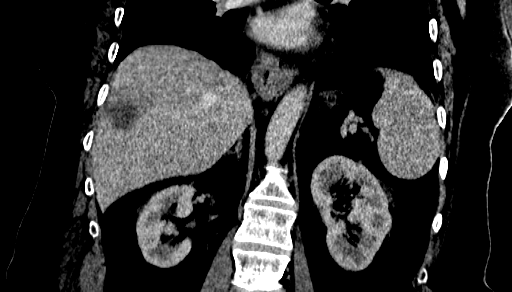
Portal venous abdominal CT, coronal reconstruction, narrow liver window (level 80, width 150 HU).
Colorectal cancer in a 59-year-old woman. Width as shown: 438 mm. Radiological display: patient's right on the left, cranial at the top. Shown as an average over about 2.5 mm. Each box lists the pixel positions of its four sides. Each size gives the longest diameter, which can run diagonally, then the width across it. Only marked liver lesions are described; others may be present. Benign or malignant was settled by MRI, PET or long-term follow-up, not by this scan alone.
Liver: A rounded hypoattenuating lesion is seen in the right hepatic lobe; it measures about 32 x 30 mm on this plane. It measures about 45 HU relative to about 80 HU in the background liver. Position: left=104, top=97, right=140, bottom=129.
Impression: Rounded hypoattenuating lesion in the right hepatic lobe, 32 mm on this plane.
Outcome: It was classed as benign on MRI, PET or follow-up.